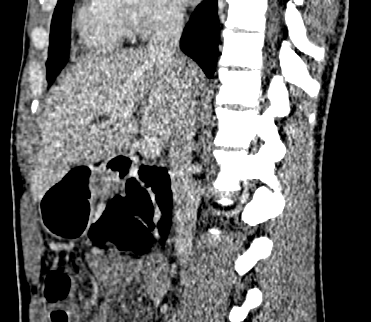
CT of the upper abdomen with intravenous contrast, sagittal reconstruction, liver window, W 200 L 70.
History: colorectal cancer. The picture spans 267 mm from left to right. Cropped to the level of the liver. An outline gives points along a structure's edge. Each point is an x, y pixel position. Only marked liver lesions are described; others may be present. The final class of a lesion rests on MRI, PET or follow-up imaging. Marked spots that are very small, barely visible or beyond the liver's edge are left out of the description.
FINDINGS: No liver lesion is outlined on this plane. Liver attenuation is about 90 HU.